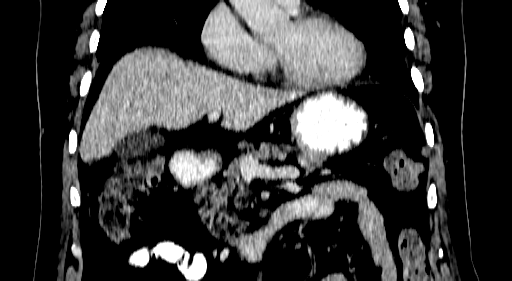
CT of the liver, coronal reconstruction, narrow liver window (level 50, width 160 HU).
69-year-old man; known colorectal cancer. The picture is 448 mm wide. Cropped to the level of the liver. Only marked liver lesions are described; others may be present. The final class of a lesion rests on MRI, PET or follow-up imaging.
Description: No liver lesion was outlined on this plane.